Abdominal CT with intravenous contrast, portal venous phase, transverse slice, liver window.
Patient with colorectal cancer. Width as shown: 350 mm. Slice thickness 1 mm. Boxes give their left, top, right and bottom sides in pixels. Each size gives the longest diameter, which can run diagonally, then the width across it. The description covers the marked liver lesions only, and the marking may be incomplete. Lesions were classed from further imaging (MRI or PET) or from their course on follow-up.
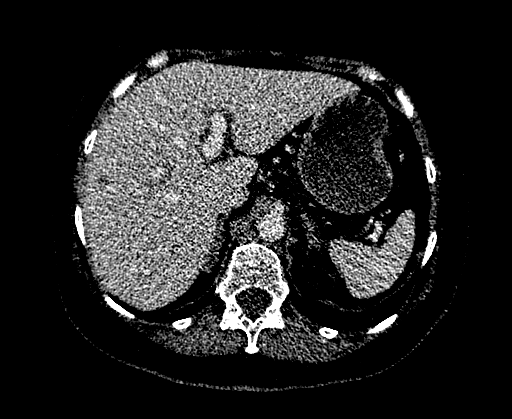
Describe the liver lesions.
A hypoattenuating lesion is seen in the right liver lobe; it measures about 0.8 cm on this slice.
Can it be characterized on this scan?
It is too small to characterize on this CT alone.
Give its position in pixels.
It lies within left=98, top=175, right=107, bottom=185.
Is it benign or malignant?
It was classed as benign on MRI, PET or follow-up.